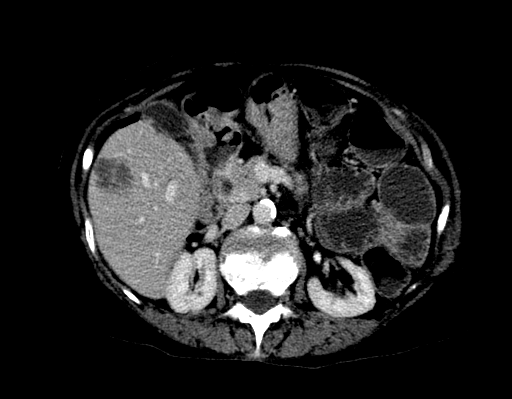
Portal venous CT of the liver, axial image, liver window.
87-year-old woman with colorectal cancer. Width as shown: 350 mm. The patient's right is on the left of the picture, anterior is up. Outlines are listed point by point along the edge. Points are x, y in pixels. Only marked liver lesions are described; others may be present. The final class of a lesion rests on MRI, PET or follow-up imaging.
There is a rounded heterogeneous focal lesion in the right lobe, measuring about 29 x 26 mm. Its attenuation varies from about 40 to 65 HU, relative to about 95 HU in the background liver. Outline: 100,159 126,161 134,176 132,187 128,190 127,194 120,196 117,194 107,193 98,186 95,168 97,167. It proved malignant.